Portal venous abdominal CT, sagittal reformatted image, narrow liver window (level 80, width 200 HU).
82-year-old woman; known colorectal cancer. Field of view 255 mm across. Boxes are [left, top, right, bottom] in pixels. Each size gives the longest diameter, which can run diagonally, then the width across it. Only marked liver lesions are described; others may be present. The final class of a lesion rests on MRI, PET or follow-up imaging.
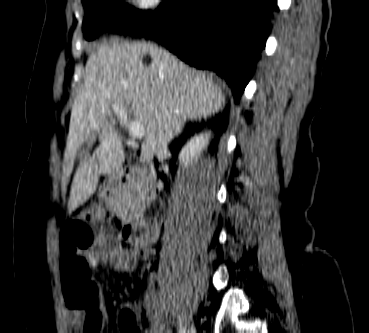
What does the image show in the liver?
This plane shows a markedly hypoattenuating lesion of about 10 x 7 mm in the liver.
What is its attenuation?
It measures about 15 HU relative to about 100 HU in the background liver. It is well defined.
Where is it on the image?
Position: [142, 52, 152, 66].
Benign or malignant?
Benign.